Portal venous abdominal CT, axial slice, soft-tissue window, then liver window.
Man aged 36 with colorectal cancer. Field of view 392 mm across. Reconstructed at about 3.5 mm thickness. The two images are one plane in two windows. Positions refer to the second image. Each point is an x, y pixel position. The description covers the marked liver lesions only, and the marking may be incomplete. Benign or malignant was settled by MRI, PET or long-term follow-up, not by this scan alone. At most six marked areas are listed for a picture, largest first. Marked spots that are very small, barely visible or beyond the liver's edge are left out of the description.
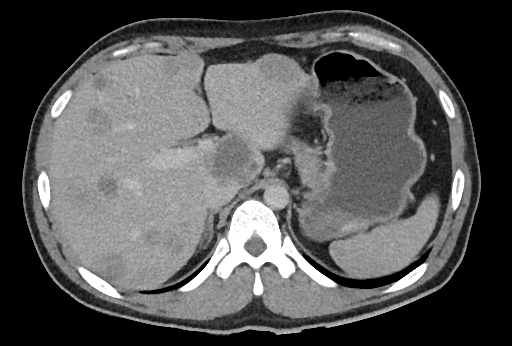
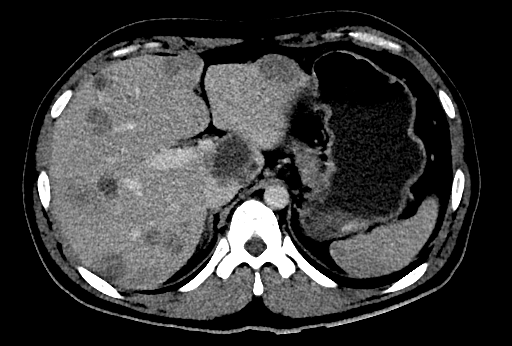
- Findings: At least ten marked areas are seen in the liver on this slice. Areas 2 and 6 join outside this slice. (1) 38 by 34 mm heterogeneous mass in the liver, at (235, 160). (2) Hypoattenuating focal lesion, 26 by 24 mm, about 55 HU, in the right liver lobe, posteriorly, at (111, 266). (3) Ovoid hypoattenuating lesion, 24 by 17 mm, about 60 HU, in the right hepatic lobe, at (101, 122). (4) Mildly hypoattenuating lesion, 29 by 15 mm, about 60 HU, in the liver, at (172, 67). (5) 18 by 14 mm hypoattenuating focal lesion in the right hepatic lobe, posteriorly, about 65 HU, at (173, 243). (6) Rounded hypoattenuating lesion, 16 by 14 mm, about 40 HU, in the right hepatic lobe, at (108, 186).
- Appearance: Most of area 1 measures between 25 and 50 HU, relative to about 90 HU in the background liver.
- Impression: Multiple liver lesions in both lobes, up to 38 mm here.
- Outcome: All of them were classed as malignant on MRI, PET or follow-up.